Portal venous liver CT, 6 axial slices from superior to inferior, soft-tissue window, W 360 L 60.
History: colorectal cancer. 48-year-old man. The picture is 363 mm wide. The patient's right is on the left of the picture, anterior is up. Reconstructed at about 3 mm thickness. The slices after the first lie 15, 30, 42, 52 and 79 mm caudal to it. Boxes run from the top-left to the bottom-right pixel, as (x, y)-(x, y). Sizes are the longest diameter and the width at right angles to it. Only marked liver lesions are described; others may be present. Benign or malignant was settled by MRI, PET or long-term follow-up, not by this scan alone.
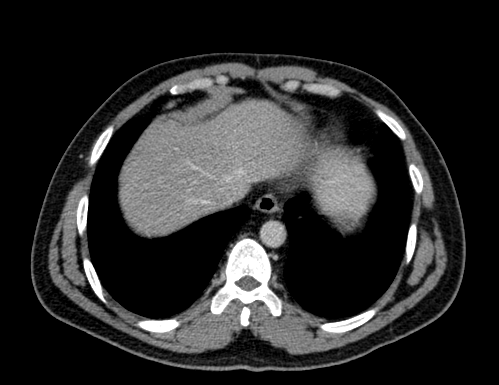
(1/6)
No liver lesion was outlined on this slice. The liver measures about 85 HU.
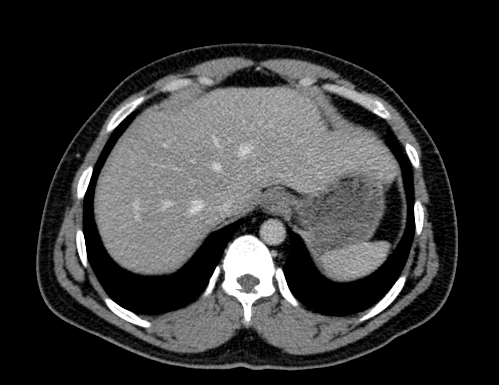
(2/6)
No liver lesion was outlined on this slice. The liver measures about 90 HU.
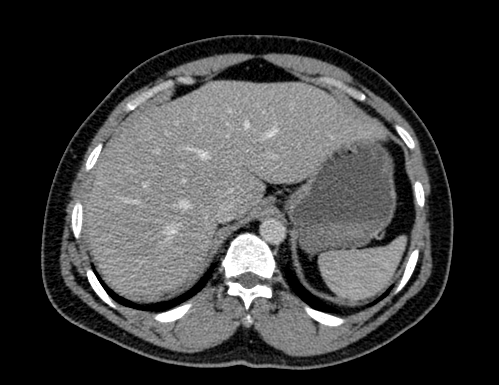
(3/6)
No focal liver lesion is marked on this slice. Liver attenuation is about 85 HU.
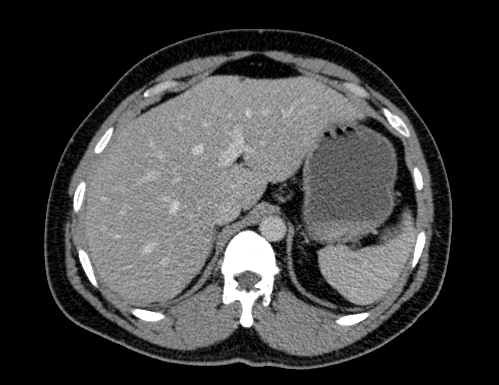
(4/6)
There is a hypoattenuating lesion in the left hepatic lobe, subcapsular, measuring about 0.6 x 0.4 cm. It is too small to characterize on this CT alone. Position: (238, 76)-(244, 83).
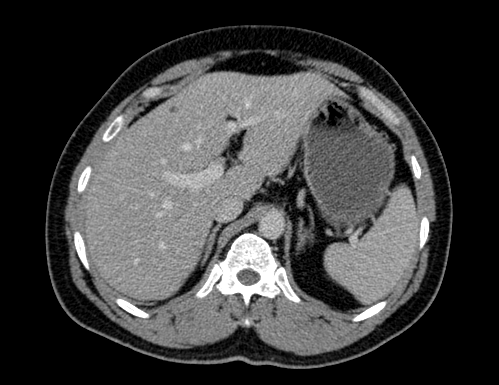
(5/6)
Hypoattenuating lesion in the liver, about 0.8 cm. It is too small to characterize. Its bounding box is (168, 104)-(178, 113).
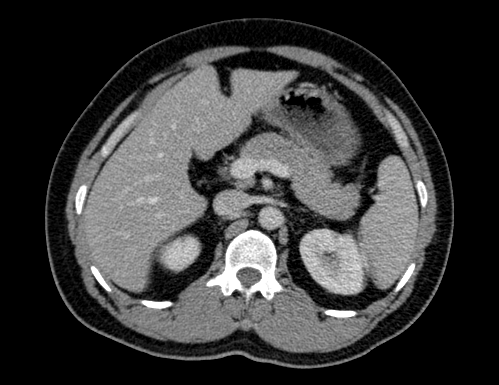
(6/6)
No focal liver lesion is marked on this slice. Liver attenuation is about 90 HU.
IMPRESSION: Two liver lesions are marked in the scan.
Outcome: On further imaging or long-term follow-up, both proved benign.